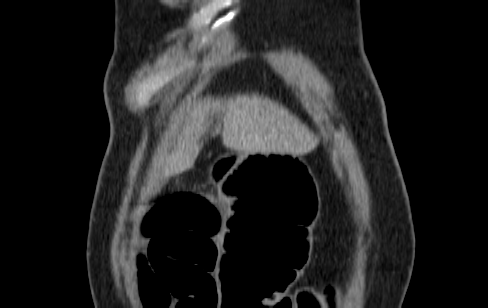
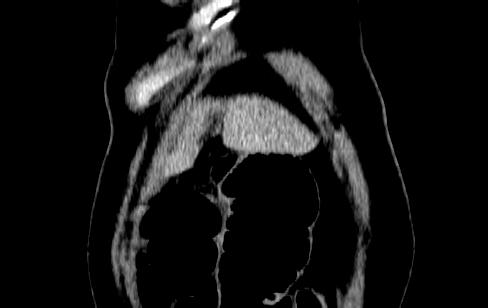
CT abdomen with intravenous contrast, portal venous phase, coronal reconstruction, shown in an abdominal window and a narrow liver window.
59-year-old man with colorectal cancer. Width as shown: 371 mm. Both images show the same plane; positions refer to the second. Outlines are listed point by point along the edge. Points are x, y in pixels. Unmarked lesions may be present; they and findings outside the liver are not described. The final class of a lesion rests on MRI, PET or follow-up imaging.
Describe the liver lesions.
Markedly hypoattenuating lesion in the left hepatic lobe, subcapsular, about 2.8 x 1.2 cm.
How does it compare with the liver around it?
Its attenuation is about 0 HU; the background liver is about 65 HU.
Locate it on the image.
Outline: 210,111 220,111 220,122 219,125 215,126 215,131 213,133 210,133 204,141 200,141 200,134 204,131 204,124 206,118 208,118 211,114.
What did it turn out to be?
On further imaging or long-term follow-up, it proved benign.